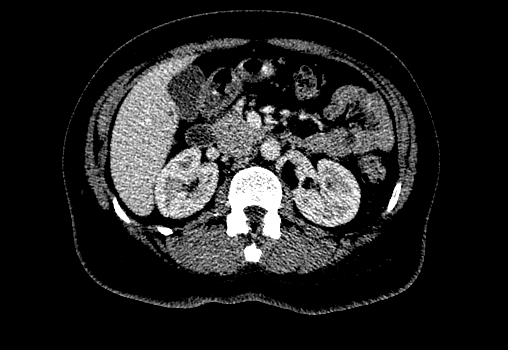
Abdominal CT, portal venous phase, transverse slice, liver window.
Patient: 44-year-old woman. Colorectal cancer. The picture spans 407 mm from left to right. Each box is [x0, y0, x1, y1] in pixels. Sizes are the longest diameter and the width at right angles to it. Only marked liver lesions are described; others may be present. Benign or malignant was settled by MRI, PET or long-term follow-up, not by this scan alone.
There is a hypoattenuating lesion in the right lobe, measuring about 0.7 x 0.5 cm. It is under 1 cm, too small to characterize on CT. Position: [167, 110, 174, 115]. On further imaging or long-term follow-up, it proved benign.